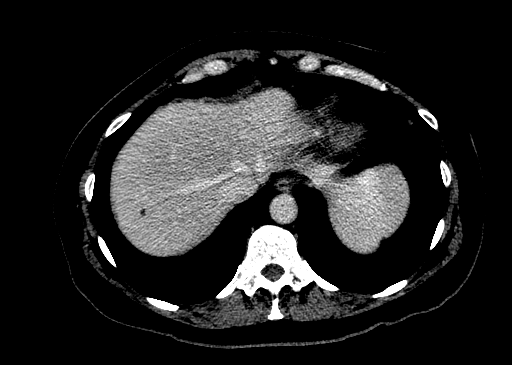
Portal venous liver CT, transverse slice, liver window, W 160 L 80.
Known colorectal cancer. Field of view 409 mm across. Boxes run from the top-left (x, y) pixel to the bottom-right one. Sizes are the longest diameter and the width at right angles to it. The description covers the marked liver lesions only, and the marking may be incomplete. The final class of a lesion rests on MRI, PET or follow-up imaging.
This slice shows a hypoattenuating lesion of about 7 mm in the right lobe, near the hepatic dome. It is too small to characterize on this CT alone. Location on the image: (140, 208) to (146, 216). MRI, PET or follow-up imaging showed it to be benign.